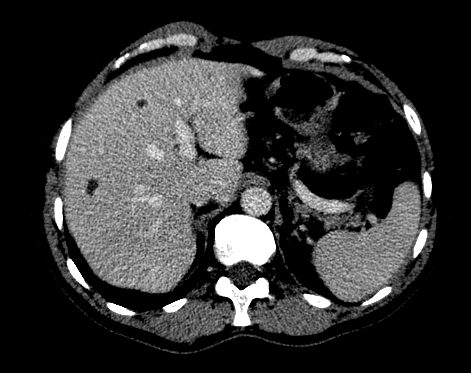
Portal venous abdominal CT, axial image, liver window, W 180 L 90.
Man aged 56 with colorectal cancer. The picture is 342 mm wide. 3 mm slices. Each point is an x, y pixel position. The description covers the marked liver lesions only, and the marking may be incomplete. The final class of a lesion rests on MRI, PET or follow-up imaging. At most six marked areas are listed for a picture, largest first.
FINDINGS: Two focal liver lesions are marked on this slice. (1) Oval markedly hypoattenuating focal lesion, 1.3 x 0.8 cm, in the right hepatic lobe, at (93, 184). (2) 0.8 x 0.6 cm hypoattenuating focal lesion in the liver, at (143, 103). Lesion 2 is under 1 cm, too small to characterize on CT. Lesion 1 has about 75 HU lower attenuation than the background liver (20 versus 95 HU). It is well defined.
IMPRESSION: Two liver lesions, the larger 1.3 cm on this slice.
Outcome: MRI, PET or follow-up imaging showed both to be benign.